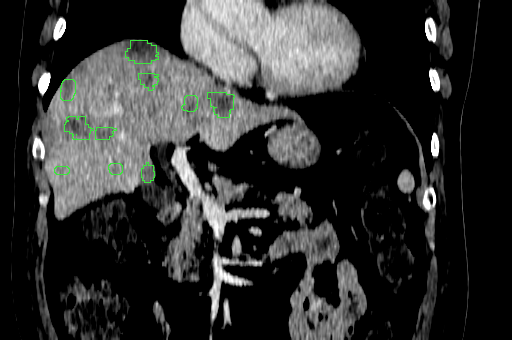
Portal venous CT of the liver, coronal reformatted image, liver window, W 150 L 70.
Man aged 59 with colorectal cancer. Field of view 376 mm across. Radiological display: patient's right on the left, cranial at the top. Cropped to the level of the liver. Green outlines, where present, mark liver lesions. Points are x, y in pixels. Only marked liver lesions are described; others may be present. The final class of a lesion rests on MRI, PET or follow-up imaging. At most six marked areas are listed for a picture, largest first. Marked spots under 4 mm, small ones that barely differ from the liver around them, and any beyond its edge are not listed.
Liver: At least seven marked liver lesions are seen on this plane. (1) 2.3 x 1.7 cm hypoattenuating focal lesion in the liver, subcapsular, at (141, 52). (2) Hypoattenuating lesion, 2.2 x 1.6 cm, in the liver, at (223, 102). (3) 2.1 x 1.5 cm hypoattenuating lesion in the right liver lobe, at (78, 127). (4) Hypoattenuating focal lesion, 1.4 x 1.1 cm, in the liver, at (148, 79). (5) 1.5 x 0.9 cm ovoid hypoattenuating lesion in the right liver lobe, at (102, 133). (6) Hypoattenuating lesion, 1.3 x 0.9 cm, in the liver, subcapsular, with the plane passing through its anterior margin, at (147, 173). Lesion 1 measures about 35 HU relative to about 70 HU in the adjacent liver.
IMPRESSION: Multiple liver lesions, up to 2.3 cm here. All are hypoattenuating to the liver.
Result of further work-up: All of them were malignant.